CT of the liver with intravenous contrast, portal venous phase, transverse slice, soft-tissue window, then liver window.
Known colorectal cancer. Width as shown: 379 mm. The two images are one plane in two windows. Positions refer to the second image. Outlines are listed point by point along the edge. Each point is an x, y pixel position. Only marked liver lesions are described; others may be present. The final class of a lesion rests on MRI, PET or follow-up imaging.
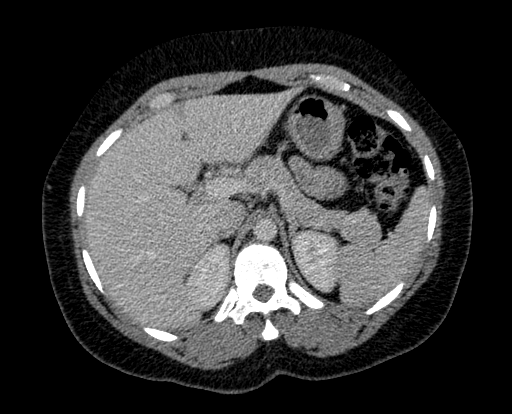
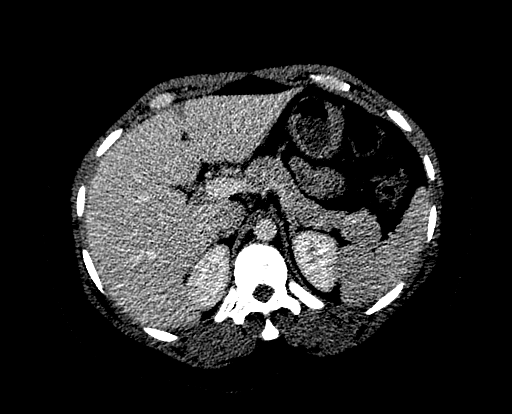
No focal lesion was marked in the liver shown.